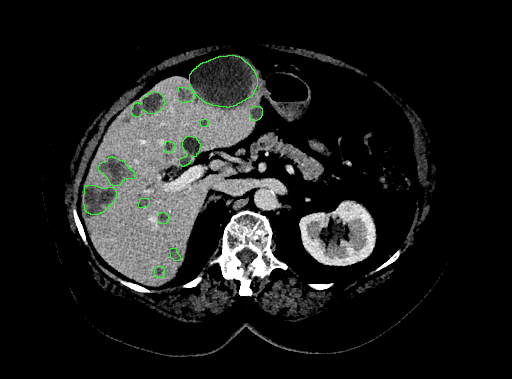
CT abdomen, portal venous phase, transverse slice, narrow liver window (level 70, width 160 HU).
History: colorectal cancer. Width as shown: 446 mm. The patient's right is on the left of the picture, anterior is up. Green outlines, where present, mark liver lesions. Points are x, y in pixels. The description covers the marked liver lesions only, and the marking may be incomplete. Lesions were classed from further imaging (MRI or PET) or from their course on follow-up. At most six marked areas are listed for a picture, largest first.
Liver: Numerous liver lesions are marked on this slice. (1) 5.9 x 4.5 cm ovoid markedly hypoattenuating lesion in the left liver lobe, extending to the liver capsule, at (225, 81). (2) Hypoattenuating lesion, 2.9 x 2.6 cm, about 40 HU, in the right lobe, at (96, 200). (3) 3.2 x 2.3 cm hypoattenuating lesion in the right liver lobe, about 45 HU, at (115, 170). (4) 3.0 x 1.7 cm hypoattenuating mass lesion in the liver, about 35 HU, at (152, 103). (5) 2.7 x 1.6 cm hypoattenuating lesion in the liver, about 25 HU, at (190, 144). (6) 1.4 x 1.2 cm round hypoattenuating focal lesion in the liver, about 55 HU, at (184, 95). Lesion 1's attenuation is about 20 HU; the background liver is about 80 HU.
Conclusion: Multiple liver lesions in both lobes, up to 5.9 cm here. All are hypoattenuating to the liver.
Result of further work-up: Lesions 1, 2, 3, 4 and 6 were malignant; lesion 5 was benign.